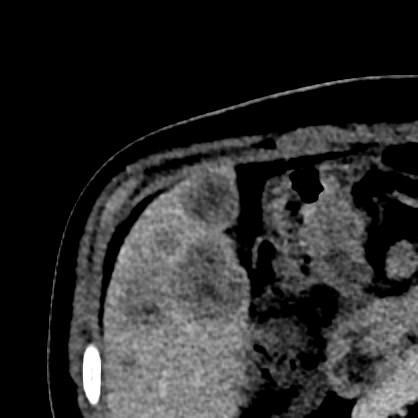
Portal venous abdominal CT, enlarged part of an axial slice, liver window, W 200 L 80.
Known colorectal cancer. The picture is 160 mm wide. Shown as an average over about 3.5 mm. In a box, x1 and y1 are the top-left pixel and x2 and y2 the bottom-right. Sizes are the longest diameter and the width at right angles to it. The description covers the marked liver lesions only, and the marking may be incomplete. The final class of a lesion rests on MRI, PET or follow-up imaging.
This slice shows five marked areas in the liver. Some of them are parts of one outlined lesion. (1) Hypoattenuating mass, 32 x 26 mm, in the right hepatic lobe, within x1=172 y1=242 x2=239 y2=321. (2) Rounded heterogeneous focal lesion, 22 x 21 mm, mostly 30 to 50 HU, in the right liver lobe, anteriorly, subcapsular, within x1=182 y1=170 x2=235 y2=227. (3) 18 x 16 mm round heterogeneous focal lesion in the right lobe, mostly 40 to 65 HU, within x1=122 y1=282 x2=165 y2=327. (4) 10 x 8 mm hypoattenuating focal lesion in the right liver lobe, within x1=154 y1=232 x2=179 y2=253. (5) Hypoattenuating lesion, 8 mm, in the right liver lobe, within x1=118 y1=352 x2=137 y2=371. Area 1's attenuation is about 50 HU; the background liver is about 80 HU. All of them proved malignant.